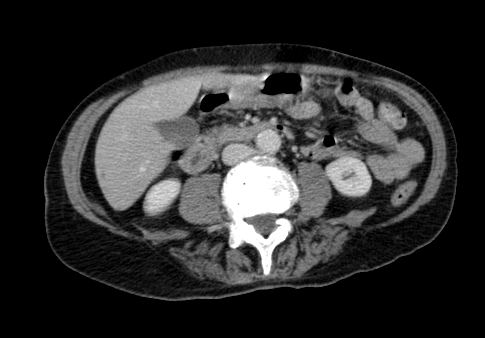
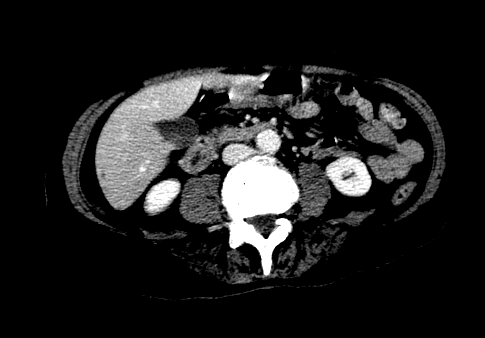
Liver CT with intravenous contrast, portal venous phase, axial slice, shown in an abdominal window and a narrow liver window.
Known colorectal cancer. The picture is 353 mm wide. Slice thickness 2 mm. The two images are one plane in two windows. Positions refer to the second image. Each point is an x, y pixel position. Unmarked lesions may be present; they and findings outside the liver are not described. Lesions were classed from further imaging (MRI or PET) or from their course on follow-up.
There is a hypoattenuating lesion in the right lobe, inferiorly, measuring about 5 mm. It is too small to characterize on this CT alone. It lies at (103, 175). It was classed as benign on MRI, PET or follow-up.